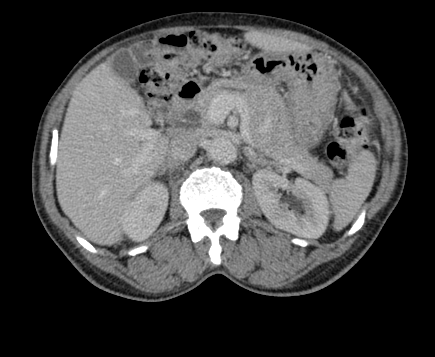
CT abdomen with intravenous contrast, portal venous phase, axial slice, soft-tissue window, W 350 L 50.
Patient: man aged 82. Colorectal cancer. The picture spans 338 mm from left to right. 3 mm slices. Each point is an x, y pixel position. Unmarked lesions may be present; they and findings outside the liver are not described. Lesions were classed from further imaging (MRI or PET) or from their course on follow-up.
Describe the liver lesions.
No focal lesion was marked in the liver shown.